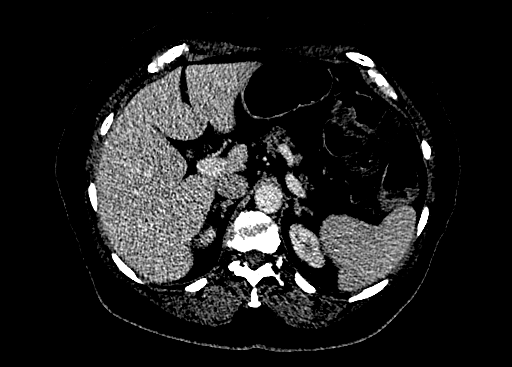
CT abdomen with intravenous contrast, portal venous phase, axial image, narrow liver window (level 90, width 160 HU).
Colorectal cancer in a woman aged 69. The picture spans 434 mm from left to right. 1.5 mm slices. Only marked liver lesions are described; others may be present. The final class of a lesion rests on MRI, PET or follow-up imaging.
Findings: No liver lesion was outlined on this slice.